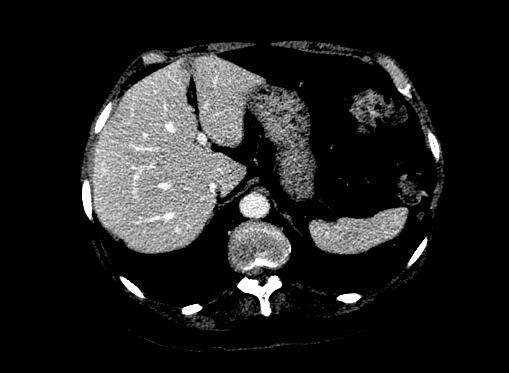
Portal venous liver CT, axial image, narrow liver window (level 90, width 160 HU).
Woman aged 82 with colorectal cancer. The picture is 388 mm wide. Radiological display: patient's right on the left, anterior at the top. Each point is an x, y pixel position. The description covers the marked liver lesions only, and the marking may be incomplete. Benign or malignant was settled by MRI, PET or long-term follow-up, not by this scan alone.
This slice shows a rounded hypoattenuating lesion of about 1.3 x 1.2 cm in the liver. It measures about 75 HU relative to about 115 HU in the background liver. It lies at (189, 67). It was classed as benign.